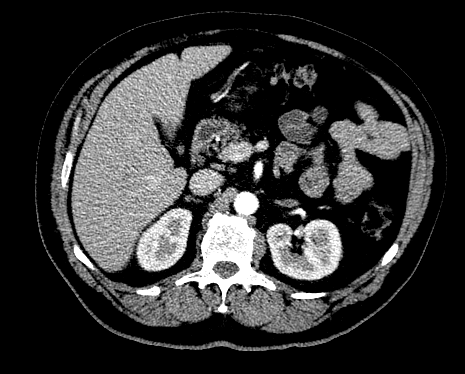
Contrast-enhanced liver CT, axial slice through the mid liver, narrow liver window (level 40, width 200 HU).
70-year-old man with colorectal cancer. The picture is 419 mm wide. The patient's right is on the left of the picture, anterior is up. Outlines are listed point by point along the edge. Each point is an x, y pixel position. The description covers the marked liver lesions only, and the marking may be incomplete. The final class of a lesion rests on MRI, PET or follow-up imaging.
Liver: No liver lesion is outlined on this slice. Liver attenuation is about 65 HU.